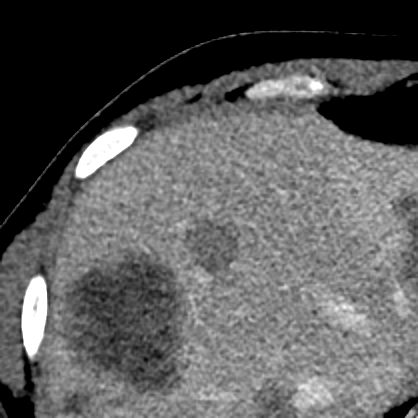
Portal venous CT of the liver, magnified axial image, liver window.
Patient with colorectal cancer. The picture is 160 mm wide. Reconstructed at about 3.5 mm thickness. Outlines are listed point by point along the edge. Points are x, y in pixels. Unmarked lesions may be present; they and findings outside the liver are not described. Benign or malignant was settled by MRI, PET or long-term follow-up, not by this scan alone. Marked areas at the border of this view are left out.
Liver: This slice shows at least two marked liver lesions. (1) 54 x 51 mm round hypoattenuating mass in the right hepatic lobe, outline 126,256 149,258 173,274 179,294 179,339 175,348 177,381 169,389 138,389 123,381 94,381 74,363 76,354 66,337 72,321 68,294 84,274 111,268. (2) Round hypoattenuating focal lesion, 20 x 19 mm, about 60 HU, in the right liver lobe, outline 208,222 227,226 239,236 239,249 235,250 227,269 219,273 208,273 200,267 198,256 190,251 190,244 186,239 188,232 193,232. Lesion 1 measures about 35 HU relative to about 85 HU in the background liver.
Impression: Multiple liver lesions in the right lobe, up to 54 mm here.
Result of further work-up: Both were malignant.